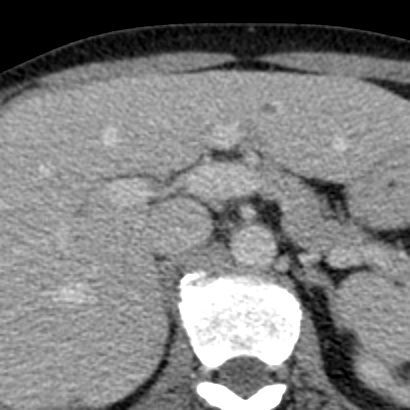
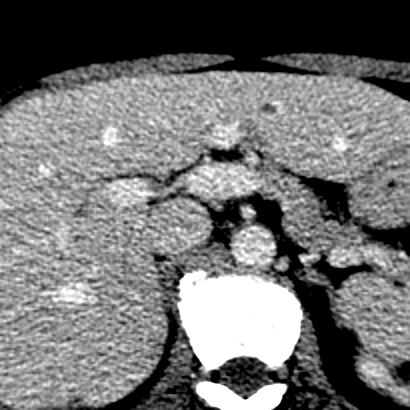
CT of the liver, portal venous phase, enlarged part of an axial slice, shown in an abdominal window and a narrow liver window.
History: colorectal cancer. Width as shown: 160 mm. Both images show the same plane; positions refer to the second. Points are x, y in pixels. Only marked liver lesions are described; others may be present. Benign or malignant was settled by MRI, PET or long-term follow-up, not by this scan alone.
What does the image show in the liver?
Two focal liver lesions are marked on this slice.
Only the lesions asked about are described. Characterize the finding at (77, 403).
Hypoattenuating lesion in the right liver lobe, posteriorly, about 0.7 x 0.4 cm. It is too small to characterize on this CT alone. It was classed as benign on MRI, PET or follow-up.
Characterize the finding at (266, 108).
Hypoattenuating lesion in the left liver lobe, about 0.7 x 0.4 cm. It is too small to characterize on this CT alone. It was classed as benign.